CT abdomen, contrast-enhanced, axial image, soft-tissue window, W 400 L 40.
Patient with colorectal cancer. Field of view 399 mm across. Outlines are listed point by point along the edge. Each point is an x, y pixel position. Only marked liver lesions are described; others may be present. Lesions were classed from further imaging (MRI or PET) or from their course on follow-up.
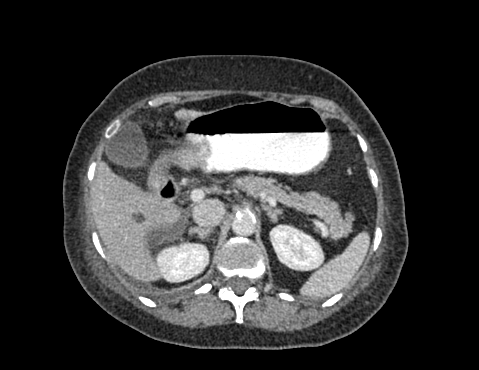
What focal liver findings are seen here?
An oval hypoattenuating lesion is seen in the right liver lobe, inferiorly; it measures about 15 x 10 mm on this slice.
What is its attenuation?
It measures about 5 HU relative to about 90 HU in the background liver. It is well defined.
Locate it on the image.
Outline: 134,209 137,211 138,210 141,211 144,215 145,220 137,223 130,214 130,211.
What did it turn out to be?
Benign.